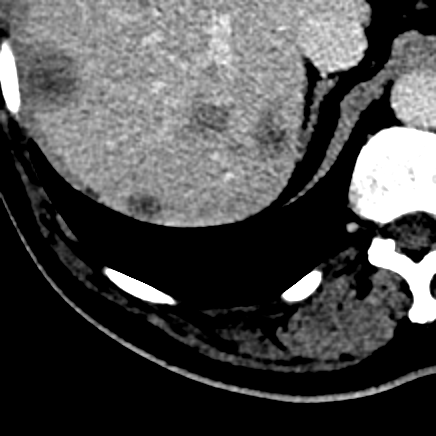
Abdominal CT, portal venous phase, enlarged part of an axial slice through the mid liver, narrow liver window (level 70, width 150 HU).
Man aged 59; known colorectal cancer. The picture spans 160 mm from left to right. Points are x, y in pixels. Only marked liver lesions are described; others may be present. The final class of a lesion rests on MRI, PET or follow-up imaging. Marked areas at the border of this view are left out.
At least four marked liver lesions are seen on this slice. (1) 27 x 20 mm hypoattenuating lesion in the right hepatic lobe, at (55, 82). (2) Lobulated or irregular heterogeneous lesion, 30 x 20 mm, mostly 40 to 65 HU, in the right lobe, posteriorly, at (271, 136). (3) 24 x 13 mm hypoattenuating lesion in the right lobe, posteriorly, about 60 HU, at (206, 118). (4) Hypoattenuating lesion, 14 x 10 mm, about 40 HU, in the right lobe, posteriorly, subcapsular, at (145, 203). Lesion 1 has about 30 HU lower attenuation than the background liver (50 versus 80 HU). All of them were classed as malignant on MRI, PET or follow-up.